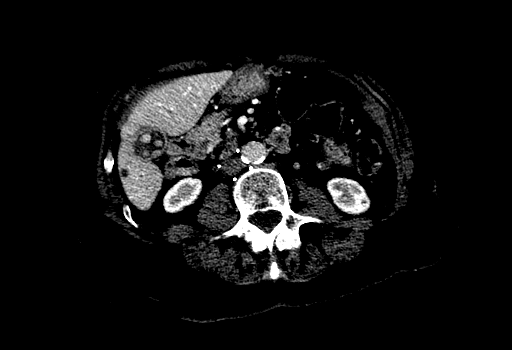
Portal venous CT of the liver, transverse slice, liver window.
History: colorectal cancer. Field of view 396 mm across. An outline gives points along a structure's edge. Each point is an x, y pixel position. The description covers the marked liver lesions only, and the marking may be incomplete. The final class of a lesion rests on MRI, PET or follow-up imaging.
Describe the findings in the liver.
A hypoattenuating lesion is seen in the right liver lobe, inferiorly, subcapsular; it measures about 8 x 6 mm on this slice.
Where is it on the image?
Outline: 123,168 127,170 126,172 128,174 126,177 120,176 120,172.
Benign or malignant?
MRI, PET or follow-up imaging showed it to be benign.